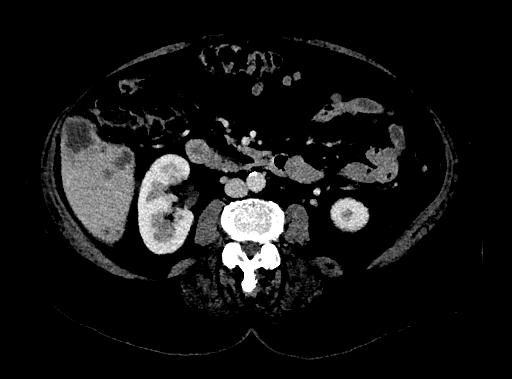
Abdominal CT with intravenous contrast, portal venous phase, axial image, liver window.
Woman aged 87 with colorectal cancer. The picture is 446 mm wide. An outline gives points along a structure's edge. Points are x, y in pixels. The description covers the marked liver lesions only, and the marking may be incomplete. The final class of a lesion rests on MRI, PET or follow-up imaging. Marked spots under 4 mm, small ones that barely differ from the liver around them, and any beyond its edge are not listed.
Description: At least three marked liver lesions are seen on this slice. (1) 3.4 x 2.7 cm hypoattenuating mass lesion in the right lobe, outline (70, 119) (82, 120) (89, 129) (92, 136) (92, 144) (88, 148) (88, 150) (82, 154) (75, 154) (73, 156) (70, 155) (63, 144) (63, 140) (65, 136) (65, 126) (67, 121). (2) Hypoattenuating lesion, 2.9 x 1.4 cm, in the right lobe, outline (119, 155) (129, 156) (130, 159) (129, 165) (125, 169) (122, 170) (115, 168) (113, 176) (109, 179) (104, 177) (104, 170) (107, 168) (112, 168) (114, 160). (3) 0.8 x 0.6 cm hypoattenuating lesion in the right lobe, outline (107, 228) (109, 229) (109, 234) (108, 236) (105, 236) (103, 235) (103, 231). Lesion 3 is too small to characterize on this CT alone. Lesion 1 has about 45 HU lower attenuation than the background liver (25 versus 70 HU).
Summary: Multiple liver lesions in the right lobe, up to 3.4 cm here. All are hypoattenuating to the liver.
Final class: All of them were malignant.